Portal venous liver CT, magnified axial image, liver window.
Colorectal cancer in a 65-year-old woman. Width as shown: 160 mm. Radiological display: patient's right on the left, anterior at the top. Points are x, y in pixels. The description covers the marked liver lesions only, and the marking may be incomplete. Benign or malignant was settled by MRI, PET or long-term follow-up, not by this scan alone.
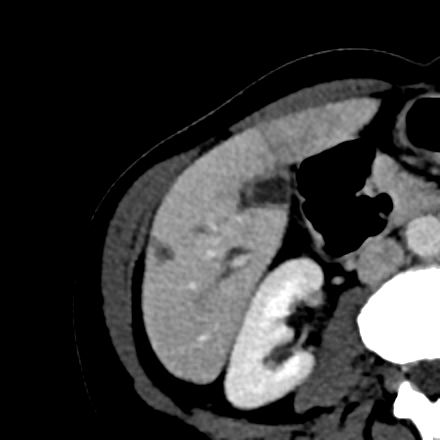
FINDINGS: Ovoid hypoattenuating lesion in the right lobe, about 13 by 9 mm. It measures about 80 HU relative to about 120 HU in the background liver. Position: (163, 249).
Conclusion: Ovoid hypoattenuating lesion of 13 mm in the right lobe.
Final classification: Malignant.